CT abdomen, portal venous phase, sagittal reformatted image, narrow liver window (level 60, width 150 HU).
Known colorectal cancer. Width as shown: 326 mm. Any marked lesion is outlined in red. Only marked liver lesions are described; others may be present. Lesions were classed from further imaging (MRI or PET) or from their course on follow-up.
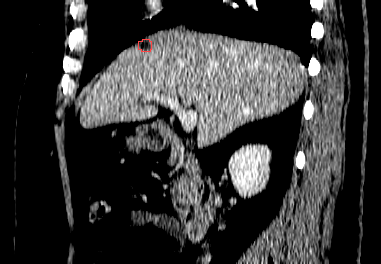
- Findings: A round markedly hypoattenuating lesion is seen in the liver, subcapsular; it measures about 1.1 x 1.0 cm on this plane.
- Appearance: It has about 75 HU lower attenuation than the background liver (0 versus 75 HU). It is well circumscribed.
- Impression: Round markedly hypoattenuating lesion in the liver, 1.1 cm on this plane.
- Outcome: It proved benign.